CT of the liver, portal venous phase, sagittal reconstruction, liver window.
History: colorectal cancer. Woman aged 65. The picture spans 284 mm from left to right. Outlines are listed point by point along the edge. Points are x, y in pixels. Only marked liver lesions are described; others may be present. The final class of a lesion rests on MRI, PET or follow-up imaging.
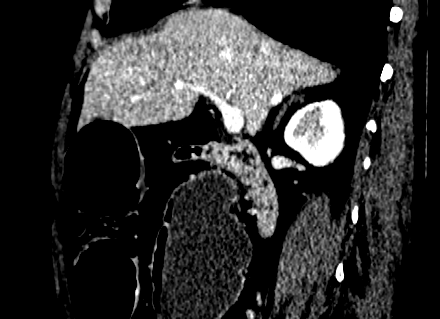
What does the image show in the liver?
No liver lesion was outlined on this plane. Liver attenuation is about 115 HU.